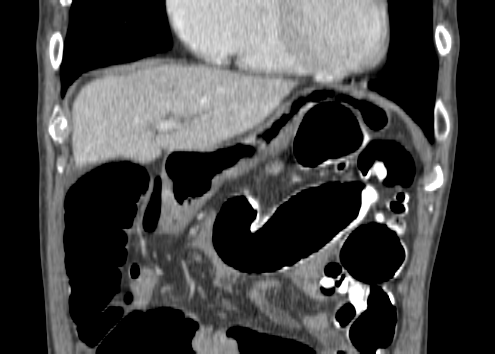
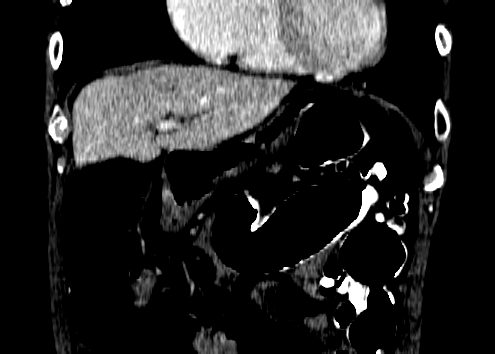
CT of the upper abdomen, portal venous phase, coronal reconstruction, soft-tissue window, then liver window.
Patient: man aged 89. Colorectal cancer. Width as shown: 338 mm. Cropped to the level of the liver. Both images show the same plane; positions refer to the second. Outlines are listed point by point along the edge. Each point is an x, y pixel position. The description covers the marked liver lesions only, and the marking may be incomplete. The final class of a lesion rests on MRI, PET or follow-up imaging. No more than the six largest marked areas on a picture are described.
No liver lesion is outlined on this plane. The liver measures about 115 HU.